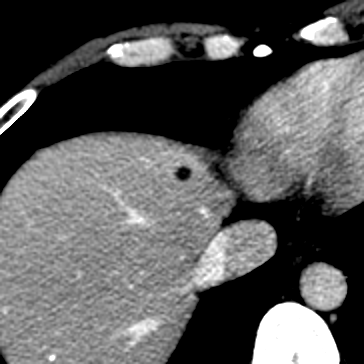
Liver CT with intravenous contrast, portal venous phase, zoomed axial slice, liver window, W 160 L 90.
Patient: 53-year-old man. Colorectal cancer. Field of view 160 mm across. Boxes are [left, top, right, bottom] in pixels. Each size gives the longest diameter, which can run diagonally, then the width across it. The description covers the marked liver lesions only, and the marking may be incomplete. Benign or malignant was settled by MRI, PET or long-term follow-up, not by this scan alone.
FINDINGS: This slice shows a hypoattenuating focal lesion of about 0.9 cm in the liver. It is too small to characterize on this CT alone. Position: [172, 166, 191, 183].
Impression: Hypoattenuating focal lesion in the liver, 0.9 cm on this slice.
Outcome: On further imaging or long-term follow-up, it proved benign.